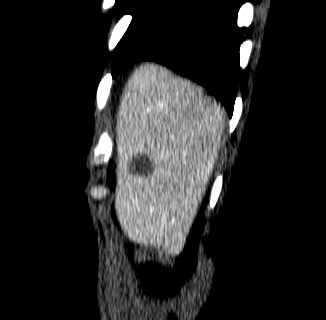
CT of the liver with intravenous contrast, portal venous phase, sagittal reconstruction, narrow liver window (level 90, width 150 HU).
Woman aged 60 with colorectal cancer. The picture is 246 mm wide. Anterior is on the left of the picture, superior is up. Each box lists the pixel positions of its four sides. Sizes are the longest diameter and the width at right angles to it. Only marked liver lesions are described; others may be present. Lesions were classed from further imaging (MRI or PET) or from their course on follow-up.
Liver: Hypoattenuating lesion in the right lobe, about 20 by 18 mm. It has about 55 HU lower attenuation than the background liver (55 versus 110 HU). Location on the image: left=128, top=151, right=154, bottom=174.
Summary: Hypoattenuating lesion in the right lobe, 20 mm on this plane.
Result of further work-up: Malignant lesion.